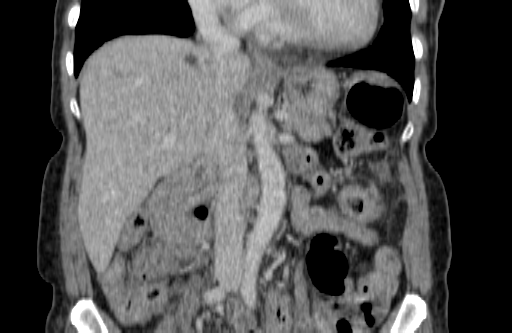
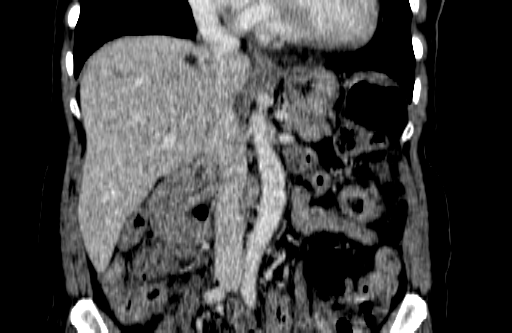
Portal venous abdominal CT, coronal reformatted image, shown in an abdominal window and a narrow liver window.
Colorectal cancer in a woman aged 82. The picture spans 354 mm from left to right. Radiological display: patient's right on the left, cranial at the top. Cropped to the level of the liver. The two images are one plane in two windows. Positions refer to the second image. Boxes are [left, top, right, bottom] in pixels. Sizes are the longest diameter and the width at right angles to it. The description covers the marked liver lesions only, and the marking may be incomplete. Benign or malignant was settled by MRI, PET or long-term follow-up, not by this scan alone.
Description: This plane shows a markedly hypoattenuating lesion of about 11 by 8 mm in the liver. Its attenuation is about 15 HU; the background liver is about 95 HU. Its margin is well defined. Position: [184, 52, 197, 66].
IMPRESSION: Markedly hypoattenuating lesion of 11 mm in the liver.
Result of further work-up: Benign lesion.